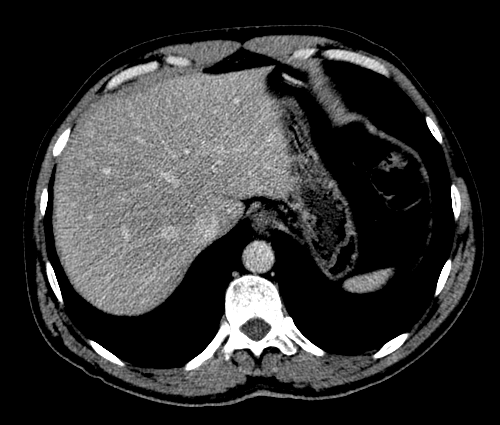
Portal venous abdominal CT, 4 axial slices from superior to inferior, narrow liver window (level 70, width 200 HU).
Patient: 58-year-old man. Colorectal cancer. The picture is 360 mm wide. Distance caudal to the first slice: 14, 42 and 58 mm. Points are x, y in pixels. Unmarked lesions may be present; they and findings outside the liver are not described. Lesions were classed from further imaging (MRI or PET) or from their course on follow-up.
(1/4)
No liver lesion is outlined on this slice.
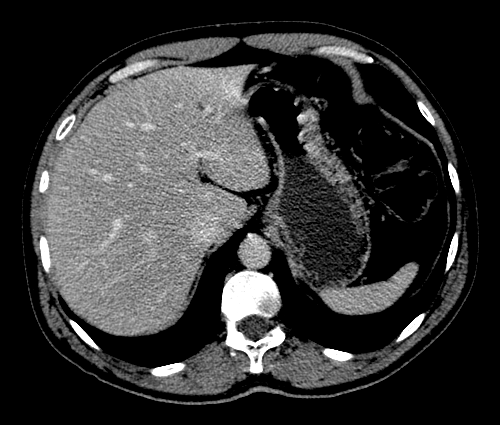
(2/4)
A hypoattenuating focal lesion is seen in the left lobe; it measures about 0.7 cm on this slice. It is too small to characterize. Location on the image: (200, 107).
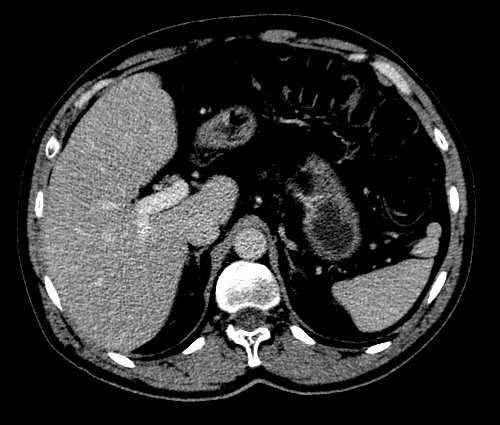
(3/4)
No liver lesion is outlined on this slice.
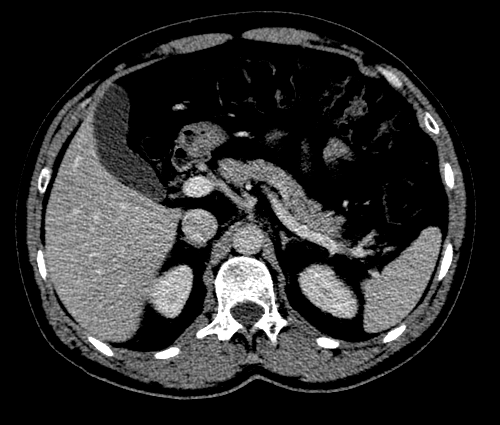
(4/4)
No liver lesion is outlined on this slice.
Impression: The scan shows one marked liver lesion in the left lobe.
Outcome: MRI, PET or follow-up imaging showed it to be benign.